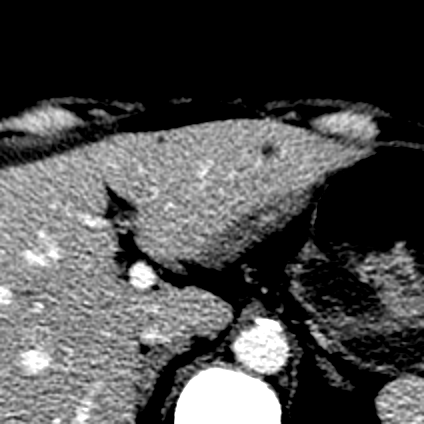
Portal venous liver CT, enlarged axial view, liver window, W 150 L 90.
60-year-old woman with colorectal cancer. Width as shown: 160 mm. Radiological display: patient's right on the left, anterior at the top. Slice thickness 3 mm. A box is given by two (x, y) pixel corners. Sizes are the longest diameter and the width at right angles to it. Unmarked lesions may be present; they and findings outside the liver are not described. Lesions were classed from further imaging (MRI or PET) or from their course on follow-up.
Description: A hypoattenuating lesion is seen in the left hepatic lobe; it measures about 8 mm on this slice. It is too small to characterize. It lies within (260, 142)-(281, 161).
Impression: Hypoattenuating lesion in the left hepatic lobe, 8 mm on this slice.
Outcome: On further imaging or long-term follow-up, it proved benign.